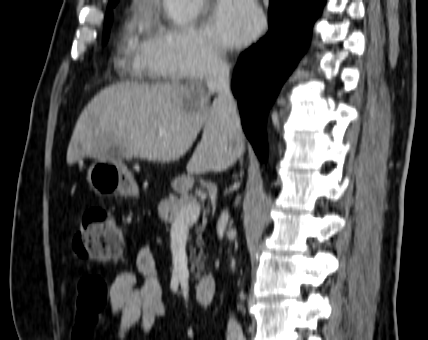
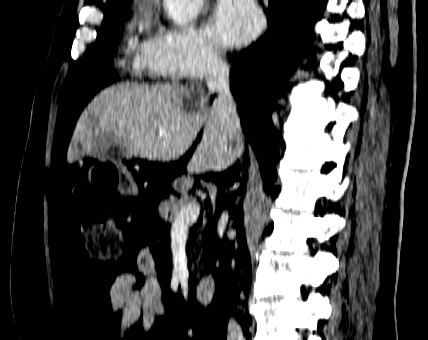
Liver CT with intravenous contrast, portal venous phase, sagittal reformatted image, shown in an abdominal window and a narrow liver window.
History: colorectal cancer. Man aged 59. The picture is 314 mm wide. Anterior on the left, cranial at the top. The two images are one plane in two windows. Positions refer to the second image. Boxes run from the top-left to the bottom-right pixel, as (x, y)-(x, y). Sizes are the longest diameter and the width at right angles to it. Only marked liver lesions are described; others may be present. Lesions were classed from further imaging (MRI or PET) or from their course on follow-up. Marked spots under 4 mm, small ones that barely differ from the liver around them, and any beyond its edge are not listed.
{"findings": "At least four marked liver lesions are seen on this plane. (1) 27 x 14 mm heterogeneous lesion in the left lobe, within (91, 139)-(127, 157). (2) 20 x 16 mm hypoattenuating lesion in the liver, within (178, 93)-(201, 116). (3) Mildly hypoattenuating focal lesion, 14 x 7 mm, in the left hepatic lobe, with the plane passing through its left margin, within (86, 114)-(97, 130). (4) 9 x 4 mm hypoattenuating lesion in the liver, within (227, 139)-(237, 143).", "appearance": "Lesion 1 measures mostly 30 to 55 HU, relative to about 75 HU in the background liver.", "impression": "Multiple liver lesions, up to 27 mm here.", "outcome": "On further imaging or long-term follow-up, those listed proved malignant."}